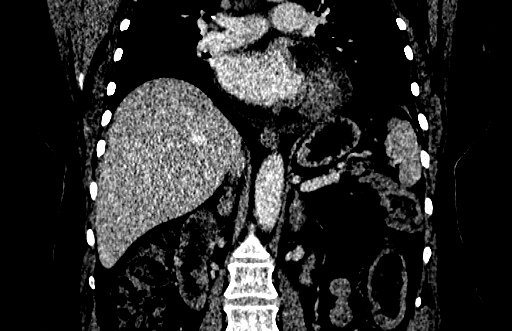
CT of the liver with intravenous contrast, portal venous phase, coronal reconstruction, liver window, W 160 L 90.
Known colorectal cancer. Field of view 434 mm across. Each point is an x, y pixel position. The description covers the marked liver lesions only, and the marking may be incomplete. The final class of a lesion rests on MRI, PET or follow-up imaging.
No liver lesion is outlined on this plane.